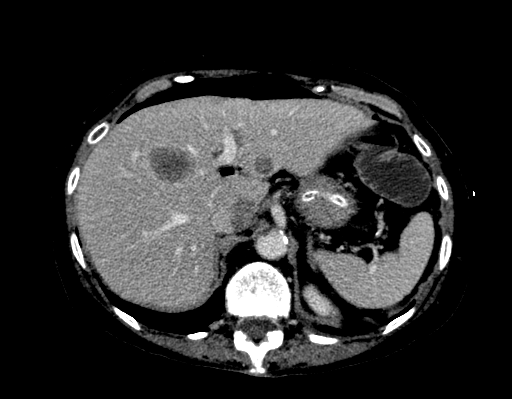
Abdominal CT, portal venous phase, transverse slice, narrow liver window (level 80, width 200 HU).
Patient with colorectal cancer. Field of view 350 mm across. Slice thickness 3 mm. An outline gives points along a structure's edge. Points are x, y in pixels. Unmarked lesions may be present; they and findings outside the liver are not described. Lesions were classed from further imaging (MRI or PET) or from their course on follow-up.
FINDINGS: Three marked liver lesions are seen on this slice. (1) 31 x 24 mm hypoattenuating lesion in the liver, outline 158,148 172,148 187,153 190,160 193,162 192,170 185,178 179,181 170,182 162,180 156,174 152,166 152,162 150,161 150,154. (2) Oval hypoattenuating focal lesion, 22 x 13 mm, in the liver, with the slice passing through its inferior margin, outline 241,201 252,202 254,204 254,209 252,210 252,214 248,223 242,228 235,228 231,223 235,215 236,204. (3) 13 x 12 mm hypoattenuating focal lesion in the left hepatic lobe, outline 262,157 269,157 272,162 271,172 267,175 259,173 256,169 256,162. Lesion 1 measures about 50 HU relative to about 90 HU in the background liver.
IMPRESSION: Three liver lesions, the largest 31 mm on this slice. All are hypoattenuating to the liver.
Outcome: All of them were classed as malignant on MRI, PET or follow-up.